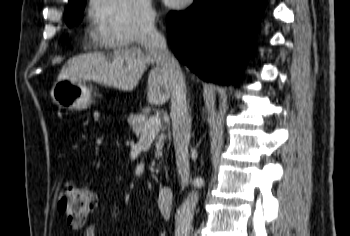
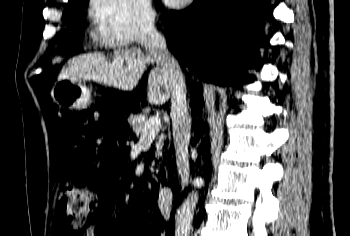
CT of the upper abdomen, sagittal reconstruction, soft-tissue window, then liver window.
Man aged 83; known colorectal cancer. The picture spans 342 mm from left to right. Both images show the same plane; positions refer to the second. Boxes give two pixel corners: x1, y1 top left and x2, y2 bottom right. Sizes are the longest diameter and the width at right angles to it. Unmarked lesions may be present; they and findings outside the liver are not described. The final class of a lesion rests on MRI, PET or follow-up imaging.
- Findings: Four focal liver lesions are marked on this plane. (1) 12 x 11 mm rounded markedly hypoattenuating lesion in the left liver lobe, within x1=104 y1=51 x2=115 y2=62. (2) 10 x 7 mm hypoattenuating lesion in the liver, within x1=160 y1=84 x2=167 y2=93. (3) 8 x 4 mm hypoattenuating focal lesion in the left lobe, within x1=124 y1=59 x2=127 y2=67. (4) 6 x 4 mm hypoattenuating lesion in the left hepatic lobe, subcapsular, within x1=64 y1=63 x2=68 y2=67. Lesions 3 and 4 are too small to characterize.
- Appearance: Lesion 1's attenuation is about 10 HU; the background liver is about 70 HU. It is well circumscribed.
- Impression: Four liver lesions, the largest 12 mm on this plane. All are hypoattenuating to the liver.
- Outcome: All of them were benign.